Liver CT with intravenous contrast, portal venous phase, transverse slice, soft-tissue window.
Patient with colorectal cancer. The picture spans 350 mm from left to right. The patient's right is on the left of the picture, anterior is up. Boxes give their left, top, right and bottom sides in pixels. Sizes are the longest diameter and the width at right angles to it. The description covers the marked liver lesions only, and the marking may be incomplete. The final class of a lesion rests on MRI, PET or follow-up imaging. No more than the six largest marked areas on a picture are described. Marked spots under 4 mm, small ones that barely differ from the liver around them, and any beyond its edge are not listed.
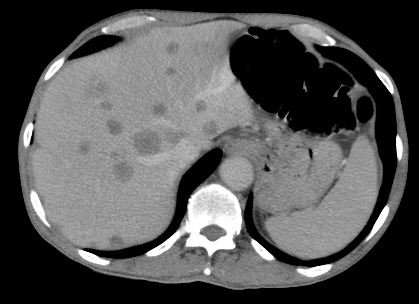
- Findings: This slice shows many marked lesions scattered through the liver. (1) Hypoattenuating focal lesion, 26 by 25 mm, in the liver, within left=132, top=131, right=161, bottom=156. (2) Ovoid heterogeneous lesion, 27 by 18 mm, mostly 40 to 70 HU, in the right hepatic lobe, within left=111, top=151, right=133, bottom=181. (3) 20 by 14 mm hypoattenuating lesion in the right hepatic lobe, about 65 HU, within left=85, top=83, right=106, bottom=100. (4) 15 by 12 mm hypoattenuating lesion in the right liver lobe, about 35 HU, within left=107, top=120, right=122, bottom=134. (5) Hypoattenuating focal lesion, 13 by 12 mm, about 50 HU, in the liver, within left=204, top=122, right=218, bottom=136. (6) Hypoattenuating lesion, 13 by 11 mm, about 30 HU, in the right liver lobe, subcapsular, within left=109, top=236, right=124, bottom=248.
- Appearance: Lesion 1 measures about 45 HU relative to about 90 HU in the background liver.
- Impression: Multiple liver lesions in both lobes, up to 27 mm here.
- Outcome: All of them proved malignant.